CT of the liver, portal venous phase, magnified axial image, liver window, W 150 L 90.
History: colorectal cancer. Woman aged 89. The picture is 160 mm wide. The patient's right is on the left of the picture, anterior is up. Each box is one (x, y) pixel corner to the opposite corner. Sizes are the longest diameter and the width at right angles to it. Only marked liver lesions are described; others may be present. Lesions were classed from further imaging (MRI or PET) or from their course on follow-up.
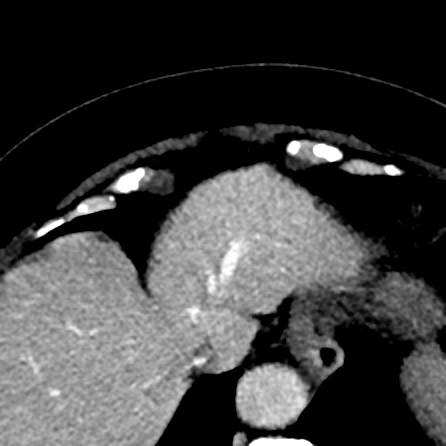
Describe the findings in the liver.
This slice shows a hypoattenuating lesion of about 4 mm in the left lobe, subcapsular.
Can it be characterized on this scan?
It is too small to characterize.
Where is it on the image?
Location on the image: (312, 198) to (323, 209).
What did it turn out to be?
MRI, PET or follow-up imaging showed it to be benign.